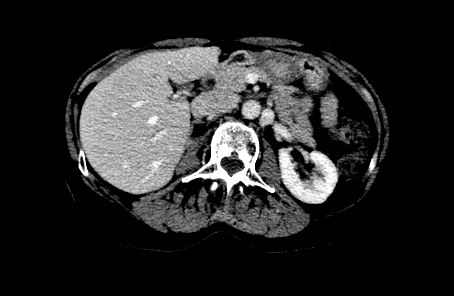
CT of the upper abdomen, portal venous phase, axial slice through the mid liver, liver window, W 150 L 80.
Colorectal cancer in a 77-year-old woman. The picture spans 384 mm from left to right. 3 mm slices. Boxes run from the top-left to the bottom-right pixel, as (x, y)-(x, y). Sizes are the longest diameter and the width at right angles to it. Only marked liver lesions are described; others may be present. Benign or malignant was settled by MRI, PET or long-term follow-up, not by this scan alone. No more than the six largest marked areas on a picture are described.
No liver lesion was outlined on this slice. Liver attenuation is about 105 HU.